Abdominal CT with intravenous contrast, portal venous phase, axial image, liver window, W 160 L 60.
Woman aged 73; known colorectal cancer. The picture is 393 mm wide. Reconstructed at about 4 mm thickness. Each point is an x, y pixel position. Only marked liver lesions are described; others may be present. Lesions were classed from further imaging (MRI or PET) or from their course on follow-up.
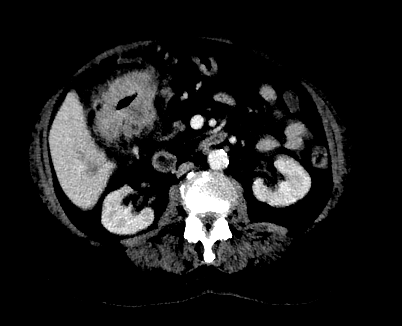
A round hypoattenuating focal lesion is seen in the right liver lobe; it measures about 1.2 x 1.0 cm on this slice. It has about 30 HU lower attenuation than the background liver (55 versus 85 HU). Position: (93, 169). MRI, PET or follow-up imaging showed it to be benign.